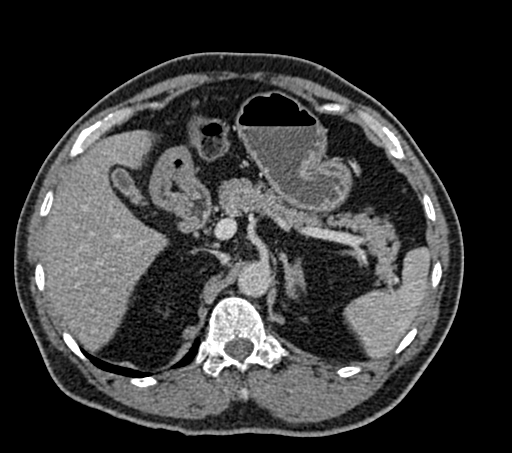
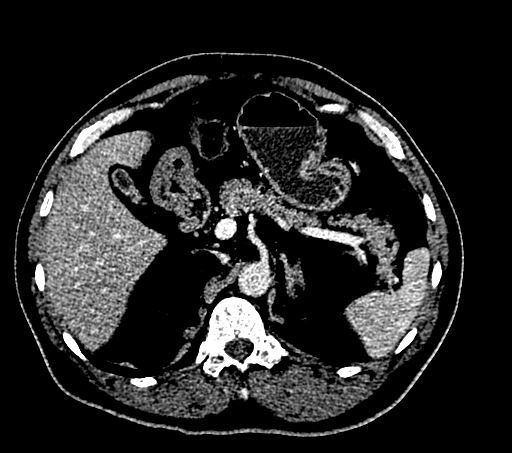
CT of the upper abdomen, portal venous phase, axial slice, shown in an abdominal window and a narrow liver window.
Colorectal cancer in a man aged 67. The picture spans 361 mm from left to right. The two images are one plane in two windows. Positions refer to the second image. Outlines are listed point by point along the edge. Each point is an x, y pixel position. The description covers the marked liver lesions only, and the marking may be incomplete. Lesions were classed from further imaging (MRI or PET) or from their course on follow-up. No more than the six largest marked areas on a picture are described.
No focal liver lesion is marked on this slice.